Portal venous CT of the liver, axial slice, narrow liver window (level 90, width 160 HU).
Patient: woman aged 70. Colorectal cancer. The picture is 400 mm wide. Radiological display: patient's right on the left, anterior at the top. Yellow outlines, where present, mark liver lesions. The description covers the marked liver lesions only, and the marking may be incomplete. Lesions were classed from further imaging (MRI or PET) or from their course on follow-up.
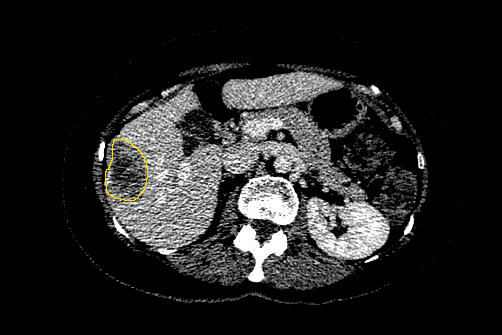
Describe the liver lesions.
Ovoid heterogeneous mass in the right hepatic lobe, about 50 x 36 mm.
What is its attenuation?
Its attenuation varies from about 30 to 80 HU, relative to about 105 HU in the background liver.
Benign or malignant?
On further imaging or long-term follow-up, it proved malignant.